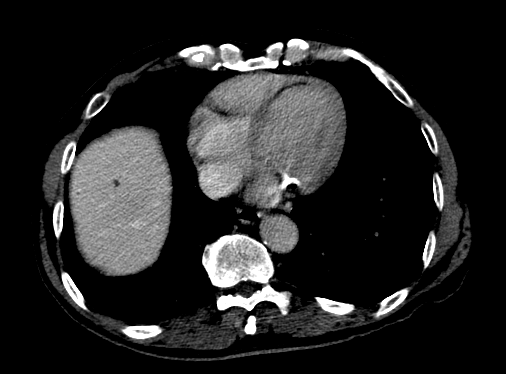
CT of the upper abdomen with intravenous contrast, portal venous phase, transverse slice through the superior part of the liver, liver window.
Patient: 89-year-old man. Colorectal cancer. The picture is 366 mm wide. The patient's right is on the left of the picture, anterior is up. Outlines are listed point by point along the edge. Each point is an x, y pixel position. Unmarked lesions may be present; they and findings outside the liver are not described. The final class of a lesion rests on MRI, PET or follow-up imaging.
Liver: A hypoattenuating lesion is seen in the right hepatic lobe; it measures about 7 mm on this slice. It is too small to characterize. Outline: 115,179 119,180 120,182 120,185 118,187 115,187 113,184 113,181.
Impression: Hypoattenuating lesion in the right hepatic lobe, 7 mm on this slice.
Outcome: MRI, PET or follow-up imaging showed it to be benign.